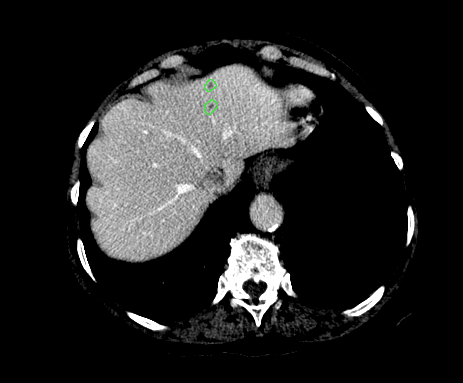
Abdominal CT, portal venous phase, transverse slice, liver window, W 150 L 90.
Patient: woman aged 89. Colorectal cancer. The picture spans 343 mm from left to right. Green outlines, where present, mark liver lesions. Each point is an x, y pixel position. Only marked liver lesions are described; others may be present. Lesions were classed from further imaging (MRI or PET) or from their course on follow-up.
Two focal liver lesions are marked on this slice. (1) 8 x 4 mm hypoattenuating lesion in the liver, at (212, 105). (2) 6 x 4 mm hypoattenuating lesion in the left hepatic lobe, at (210, 85). They are too small to characterize on this CT alone. MRI, PET or follow-up imaging showed both to be benign.